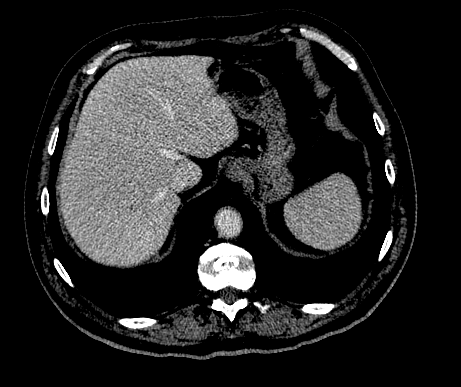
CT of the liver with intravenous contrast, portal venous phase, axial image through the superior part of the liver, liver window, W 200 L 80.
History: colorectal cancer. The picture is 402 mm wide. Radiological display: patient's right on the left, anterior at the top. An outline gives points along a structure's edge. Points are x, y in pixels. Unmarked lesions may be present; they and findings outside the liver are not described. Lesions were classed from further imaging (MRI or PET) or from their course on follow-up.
There is a hypoattenuating focal lesion in the right lobe, measuring about 7 x 5 mm. It is under 1 cm, too small to characterize on CT. Its outline runs through (132, 204) (135, 207) (135, 210) (130, 209) (130, 205). On further imaging or long-term follow-up, it proved benign.